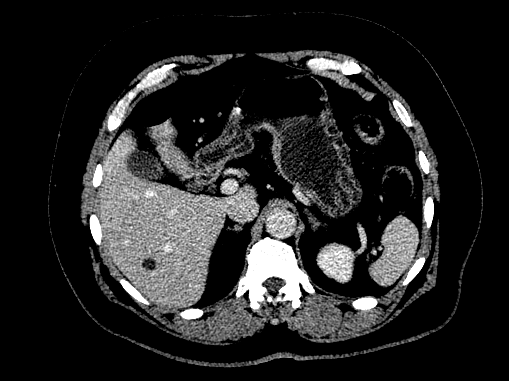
Portal venous liver CT, axial, coronal and sagittal views through a lesion, liver window, W 150 L 60.
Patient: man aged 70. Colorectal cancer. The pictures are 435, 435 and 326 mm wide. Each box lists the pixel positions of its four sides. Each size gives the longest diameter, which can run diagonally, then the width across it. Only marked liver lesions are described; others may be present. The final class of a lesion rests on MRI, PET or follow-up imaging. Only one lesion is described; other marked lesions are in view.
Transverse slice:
This slice shows a markedly hypoattenuating focal lesion of about 1.5 x 1.2 cm in the right lobe, posteriorly. Its attenuation is about 5 HU; the background liver is about 70 HU. It is well defined. Location on the image: left=140, top=256, right=157, bottom=271.
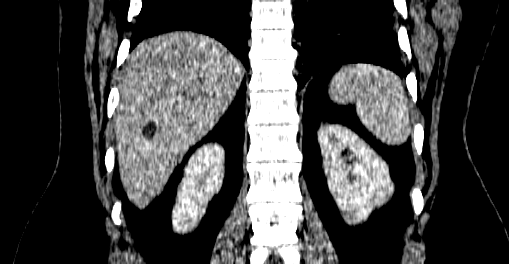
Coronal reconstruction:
1.5 x 1.3 cm. Position: left=142, top=122, right=156, bottom=137.
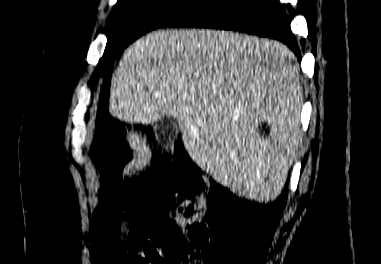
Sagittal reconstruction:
1.4 x 1.2 cm. It lies within left=257, top=122, right=270, bottom=137.
IMPRESSION: Over all slices, the lesion is 1.5 x 1.4 x 1.4 cm in extent (transverse x anteroposterior x craniocaudal), about 1.1 mL.
Result of further work-up: Benign lesion.